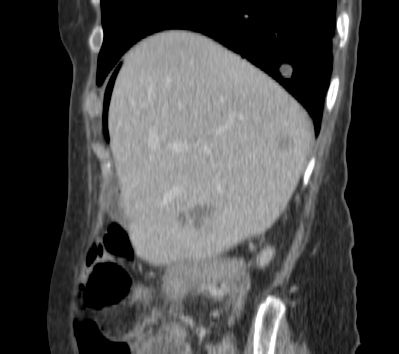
Liver CT, portal venous phase, sagittal reformatted image, soft-tissue window.
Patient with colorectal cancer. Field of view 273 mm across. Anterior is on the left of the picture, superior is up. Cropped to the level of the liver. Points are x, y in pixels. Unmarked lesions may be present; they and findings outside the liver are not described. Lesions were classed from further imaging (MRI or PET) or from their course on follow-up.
- Findings: Two focal liver lesions are marked on this plane. (1) Heterogeneous lesion, 27 by 23 mm, in the right hepatic lobe, with the plane passing through its left margin, at (199, 216). (2) 12 by 10 mm hypoattenuating lesion in the right hepatic lobe, at (283, 141).
- Appearance: Lesion 1 measures mostly 40 to 65 HU, relative to about 95 HU in the background liver.
- Impression: Two liver lesions in the right lobe, the larger 27 mm on this plane.
- Outcome: Both proved malignant.